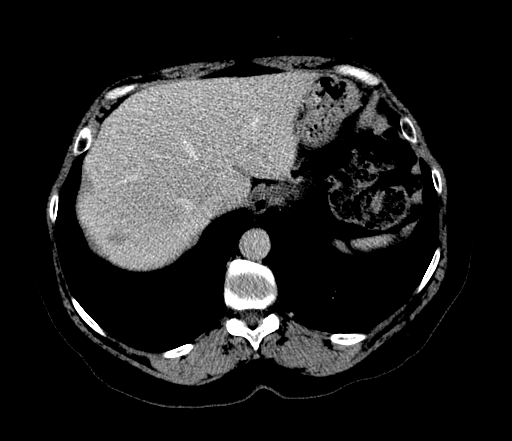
Abdominal CT with intravenous contrast, transverse slice, liver window.
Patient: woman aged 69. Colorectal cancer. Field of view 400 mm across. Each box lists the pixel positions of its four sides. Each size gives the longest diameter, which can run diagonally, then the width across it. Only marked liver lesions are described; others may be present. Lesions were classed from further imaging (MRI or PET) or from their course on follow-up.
This slice shows an ovoid hypoattenuating lesion of about 18 by 10 mm in the right hepatic lobe. It measures about 65 HU relative to about 85 HU in the background liver. Position: left=105, top=231, right=128, bottom=245. It was classed as malignant.